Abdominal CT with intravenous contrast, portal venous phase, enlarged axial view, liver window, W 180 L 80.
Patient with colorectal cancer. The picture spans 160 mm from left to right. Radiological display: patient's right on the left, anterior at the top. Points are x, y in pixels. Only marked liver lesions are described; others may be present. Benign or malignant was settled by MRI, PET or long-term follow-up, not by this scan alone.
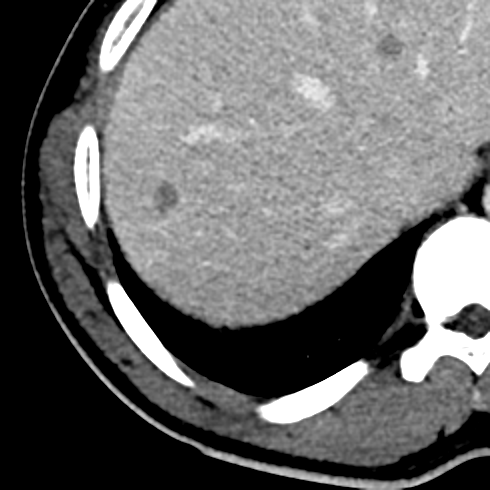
Liver: Two focal liver lesions are marked on this slice. (1) Hypoattenuating focal lesion, 10 by 8 mm, in the right lobe, at (167, 198). (2) Hypoattenuating lesion, 6 mm, in the liver, with the slice passing through its inferior margin, at (390, 48). Lesion 2 is too small to characterize. Lesion 1 has about 35 HU lower attenuation than the background liver (70 versus 105 HU).
Impression: Two liver lesions, the larger 10 mm on this slice.
Outcome: Both were classed as benign on MRI, PET or follow-up.